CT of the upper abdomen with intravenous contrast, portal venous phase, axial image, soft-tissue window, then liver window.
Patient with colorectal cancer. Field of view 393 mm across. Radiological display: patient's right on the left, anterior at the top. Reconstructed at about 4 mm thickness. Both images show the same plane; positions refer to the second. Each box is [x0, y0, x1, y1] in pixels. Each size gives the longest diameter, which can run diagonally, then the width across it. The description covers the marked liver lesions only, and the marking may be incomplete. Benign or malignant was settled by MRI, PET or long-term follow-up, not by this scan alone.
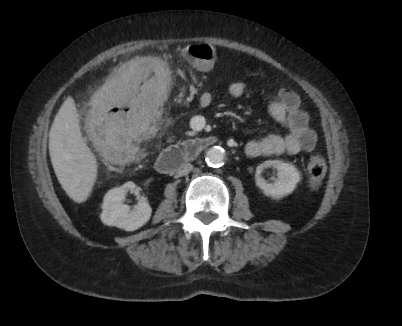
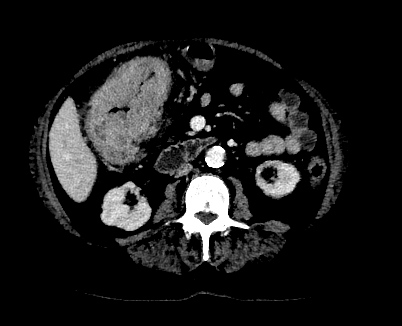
Liver: There is a nearly isoattenuating focal lesion in the right liver lobe, measuring about 1.4 x 1.1 cm. This is a slice through the superior margin of the lesion. Its attenuation is about 80 HU; the background liver is about 85 HU. Position: [75, 178, 86, 190].
Conclusion: Nearly isoattenuating focal lesion in the right liver lobe, up to 1.4 cm here.
Outcome: It was classed as benign on MRI, PET or follow-up.